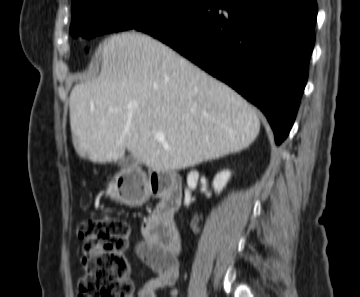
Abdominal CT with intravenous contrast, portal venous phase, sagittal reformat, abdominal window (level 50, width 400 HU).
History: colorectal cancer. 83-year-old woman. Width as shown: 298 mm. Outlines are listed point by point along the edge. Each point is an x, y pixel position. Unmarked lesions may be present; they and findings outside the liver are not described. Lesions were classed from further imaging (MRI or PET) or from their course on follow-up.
There is an oval hypoattenuating focal lesion in the left hepatic lobe, subcapsular, measuring about 1.0 x 0.6 cm. It has about 30 HU lower attenuation than the background liver (85 versus 115 HU). Its edge follows 77,150 86,150 88,154 87,156 82,156 81,154 79,154. It proved to be benign.